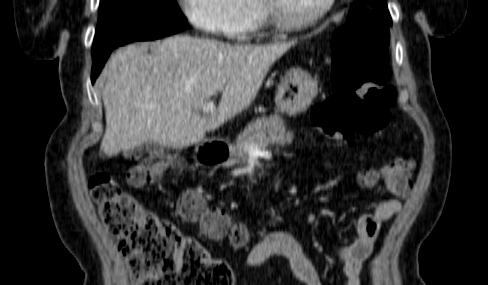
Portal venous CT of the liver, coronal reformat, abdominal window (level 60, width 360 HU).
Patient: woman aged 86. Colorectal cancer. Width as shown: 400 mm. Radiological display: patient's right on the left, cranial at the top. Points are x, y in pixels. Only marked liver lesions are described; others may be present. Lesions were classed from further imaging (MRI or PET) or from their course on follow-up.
No liver lesion was outlined on this plane. The liver measures about 95 HU.